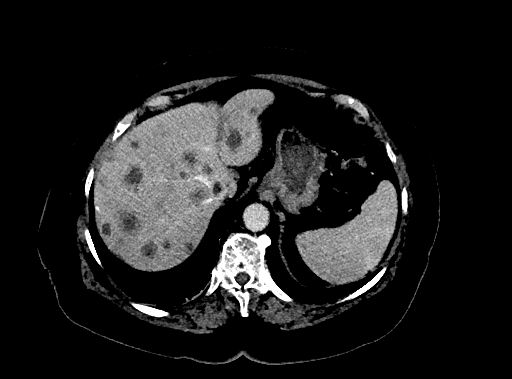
Portal venous abdominal CT, transverse slice, liver window.
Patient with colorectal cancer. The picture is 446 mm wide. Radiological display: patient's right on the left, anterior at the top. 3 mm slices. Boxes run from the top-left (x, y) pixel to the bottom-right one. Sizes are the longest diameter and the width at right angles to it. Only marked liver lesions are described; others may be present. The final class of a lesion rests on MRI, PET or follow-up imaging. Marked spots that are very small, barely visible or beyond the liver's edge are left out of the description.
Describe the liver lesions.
Numerous liver lesions are marked on this slice.
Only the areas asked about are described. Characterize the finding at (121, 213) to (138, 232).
Rounded hypoattenuating focal lesion in the right liver lobe, about 18 x 16 mm. It has about 40 HU lower attenuation than the background liver (35 versus 75 HU). It proved to be malignant.
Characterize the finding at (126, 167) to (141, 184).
Hypoattenuating focal lesion in the right hepatic lobe, about 17 x 13 mm. It measures about 35 HU relative to about 85 HU in the background liver. It proved to be malignant.
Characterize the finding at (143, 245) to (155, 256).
Round hypoattenuating lesion in the right hepatic lobe, about 11 x 11 mm. It measures about 30 HU relative to about 75 HU in the background liver. It was classed as malignant.